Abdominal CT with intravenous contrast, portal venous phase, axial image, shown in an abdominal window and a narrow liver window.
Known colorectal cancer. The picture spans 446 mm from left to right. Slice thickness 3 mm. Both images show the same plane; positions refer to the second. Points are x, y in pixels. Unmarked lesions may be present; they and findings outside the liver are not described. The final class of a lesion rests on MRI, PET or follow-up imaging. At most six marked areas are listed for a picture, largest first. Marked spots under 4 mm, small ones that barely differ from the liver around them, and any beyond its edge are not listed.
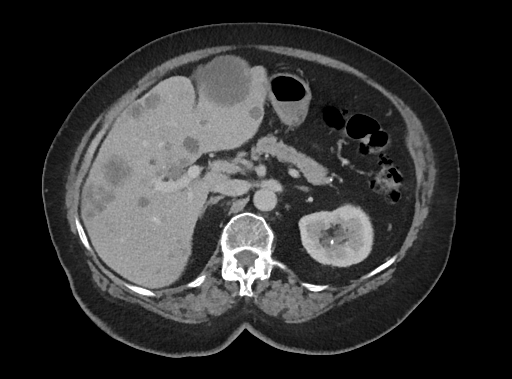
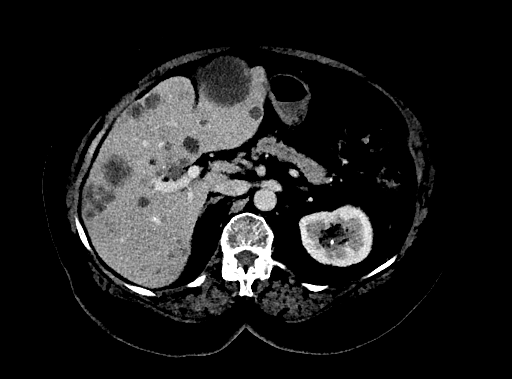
Findings: At least 12 marked areas are seen in the liver on this slice. Some of them join outside this slice. (1) 4.9 x 4.7 cm round hypoattenuating mass lesion in the left hepatic lobe, subcapsular, at (225, 82). (2) 5.6 x 2.8 cm lobulated or irregular heterogeneous lesion in the right hepatic lobe, mostly 30 to 55 HU, at (116, 171). (3) 3.1 x 1.5 cm hypoattenuating mass in the liver, about 40 HU, at (152, 102). (4) 1.7 x 1.3 cm hypoattenuating lesion in the liver, about 20 HU, at (191, 145). (5) Rounded hypoattenuating lesion, 1.2 x 1.2 cm, about 40 HU, in the left lobe, subcapsular, at (256, 113). (6) 1.0 x 1.0 cm rounded hypoattenuating focal lesion in the right hepatic lobe, about 30 HU, at (143, 202). Area 1 measures about 20 HU relative to about 80 HU in the background liver. It is well circumscribed.
Impression: Multiple liver lesions in both lobes, up to 5.6 cm here.
Outcome: Malignant: areas 1, 2, 3, 5 and 6. Benign: area 4.